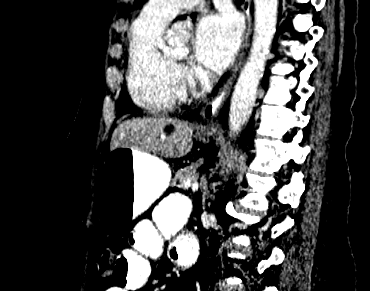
Liver CT, contrast-enhanced, sagittal reconstruction, liver window, W 150 L 90.
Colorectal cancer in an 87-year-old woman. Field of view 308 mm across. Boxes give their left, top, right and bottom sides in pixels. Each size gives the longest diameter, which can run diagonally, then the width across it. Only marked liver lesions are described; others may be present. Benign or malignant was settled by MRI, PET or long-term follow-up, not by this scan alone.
This plane shows a rounded markedly hypoattenuating lesion of about 1.1 x 1.0 cm in the left lobe. It is well defined. Position: left=163, top=124, right=174, bottom=135. It was classed as benign.